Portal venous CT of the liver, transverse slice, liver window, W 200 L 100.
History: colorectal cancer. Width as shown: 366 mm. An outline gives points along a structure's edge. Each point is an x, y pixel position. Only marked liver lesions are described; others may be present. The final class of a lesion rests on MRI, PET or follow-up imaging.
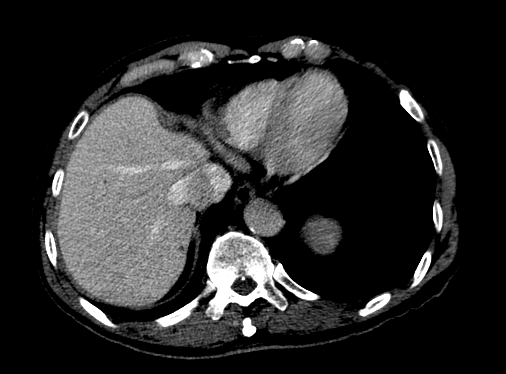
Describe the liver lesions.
There is a hypoattenuating focal lesion in the liver, measuring about 0.4 cm.
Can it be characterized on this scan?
It is too small to characterize on this CT alone.
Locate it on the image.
Its outline runs through 181,245 183,247 182,250 178,249 178,247.
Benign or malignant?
It was classed as benign on MRI, PET or follow-up.